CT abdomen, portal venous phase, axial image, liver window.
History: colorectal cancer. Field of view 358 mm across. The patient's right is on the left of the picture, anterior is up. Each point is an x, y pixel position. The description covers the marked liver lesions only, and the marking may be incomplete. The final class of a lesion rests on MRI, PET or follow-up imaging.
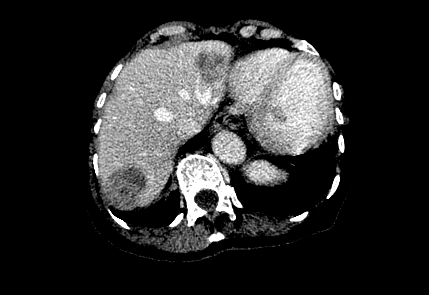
Description: Two focal liver lesions are marked on this slice. (1) Round hypoattenuating lesion, 37 x 33 mm, in the right lobe, at (125, 188). (2) 29 x 27 mm hypoattenuating lesion in the left liver lobe, at (211, 62). Lesion 1 has about 40 HU lower attenuation than the background liver (60 versus 100 HU).
Impression: Two liver lesions, one in each lobe, the larger 37 mm on this slice.
Final classification: Both were malignant.